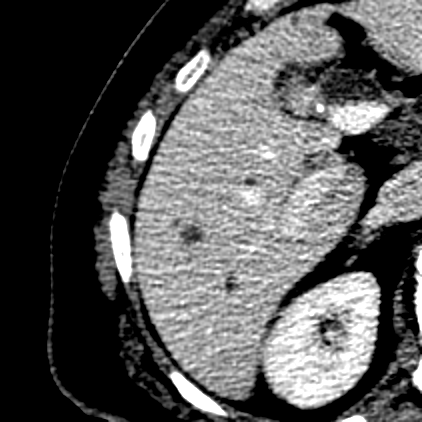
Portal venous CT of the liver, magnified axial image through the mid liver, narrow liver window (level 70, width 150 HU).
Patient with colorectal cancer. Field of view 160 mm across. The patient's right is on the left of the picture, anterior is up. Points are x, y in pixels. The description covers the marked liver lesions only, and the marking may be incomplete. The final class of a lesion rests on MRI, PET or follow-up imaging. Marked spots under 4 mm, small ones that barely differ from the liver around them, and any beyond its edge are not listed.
- Findings: This slice shows at least three marked liver lesions. (1) Hypoattenuating lesion, 0.8 cm, in the right lobe, with the slice passing through its inferior margin, at (191, 232). (2) 0.9 x 0.6 cm hypoattenuating lesion in the right hepatic lobe, at (231, 285). (3) 0.6 x 0.4 cm hypoattenuating focal lesion in the right lobe, at (249, 181). Lesions 2 and 3 are too small to characterize.
- Impression: Multiple liver lesions in the right lobe, up to 0.9 cm here. All are hypoattenuating to the liver.
- Outcome: All of them proved benign.